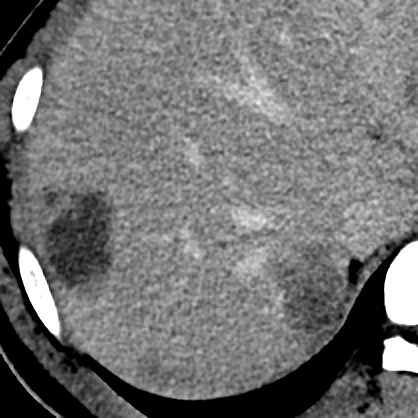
Abdominal CT with intravenous contrast, portal venous phase, zoomed axial slice, liver window.
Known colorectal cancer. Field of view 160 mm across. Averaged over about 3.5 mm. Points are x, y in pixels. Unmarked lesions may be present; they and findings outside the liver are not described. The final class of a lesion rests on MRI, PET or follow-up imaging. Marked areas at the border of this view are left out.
Findings: This slice shows at least three marked areas in the liver. Areas 1 and 3 join outside this slice. (1) 41 by 33 mm heterogeneous lesion in the right lobe, at (78, 237). (2) 32 by 26 mm hypoattenuating lesion mostly in the right hepatic lobe, about 55 HU, at (314, 290). (3) Mildly hypoattenuating focal lesion, 16 by 12 mm, about 65 HU, in the right hepatic lobe, posteriorly, subcapsular, at (151, 374). Area 1 measures mostly 20 to 45 HU, relative to about 80 HU in the background liver.
IMPRESSION: Multiple liver lesions, up to 41 mm here.
Outcome: All of them proved malignant.